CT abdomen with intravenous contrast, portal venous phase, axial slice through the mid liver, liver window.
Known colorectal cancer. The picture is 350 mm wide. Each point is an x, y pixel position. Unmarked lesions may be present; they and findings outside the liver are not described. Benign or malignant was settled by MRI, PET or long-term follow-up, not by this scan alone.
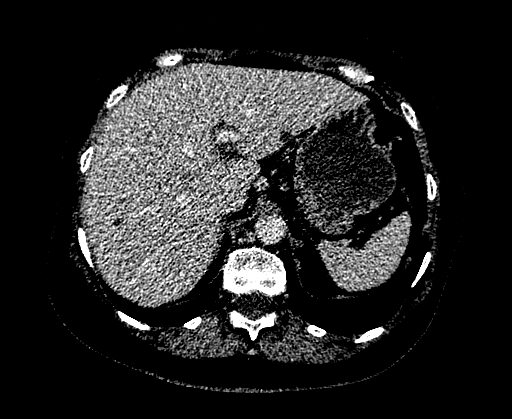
FINDINGS: This slice shows two marked liver lesions. (1) Hypoattenuating lesion, 9 x 7 mm, in the right liver lobe, at (118, 222). (2) Hypoattenuating focal lesion, 8 mm, in the left liver lobe, subcapsular, at (285, 135). They are too small to characterize on this CT alone.
Impression: Two liver lesions, one in each lobe, the larger 9 mm on this slice.
Outcome: Both were classed as benign on MRI, PET or follow-up.